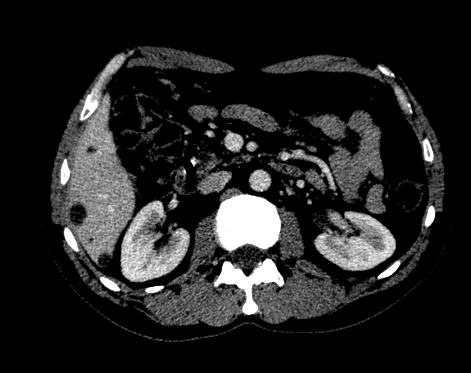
CT abdomen, portal venous phase, transverse slice, liver window, W 180 L 90.
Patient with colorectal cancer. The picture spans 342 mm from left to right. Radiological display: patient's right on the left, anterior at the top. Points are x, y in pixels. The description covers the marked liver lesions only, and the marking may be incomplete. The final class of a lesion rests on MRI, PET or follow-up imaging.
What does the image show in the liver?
Four focal liver lesions are marked on this slice.
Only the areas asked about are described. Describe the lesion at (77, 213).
Markedly hypoattenuating lesion in the right hepatic lobe, in its inferior part, about 16 x 13 mm. Its attenuation is about 5 HU; the background liver is about 95 HU. Its margin is well defined. It proved benign.
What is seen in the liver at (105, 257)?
Hypoattenuating lesion in the right hepatic lobe, in its inferior part, posteriorly, subcapsular, about 9 mm. It was classed as benign.
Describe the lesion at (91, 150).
Hypoattenuating lesion in the right hepatic lobe, inferiorly, about 7 x 5 mm. It is under 1 cm, too small to characterize on CT. MRI, PET or follow-up imaging showed it to be benign.